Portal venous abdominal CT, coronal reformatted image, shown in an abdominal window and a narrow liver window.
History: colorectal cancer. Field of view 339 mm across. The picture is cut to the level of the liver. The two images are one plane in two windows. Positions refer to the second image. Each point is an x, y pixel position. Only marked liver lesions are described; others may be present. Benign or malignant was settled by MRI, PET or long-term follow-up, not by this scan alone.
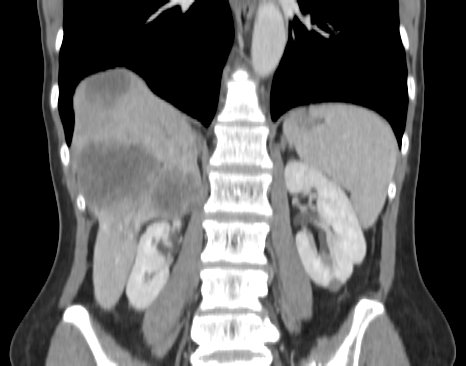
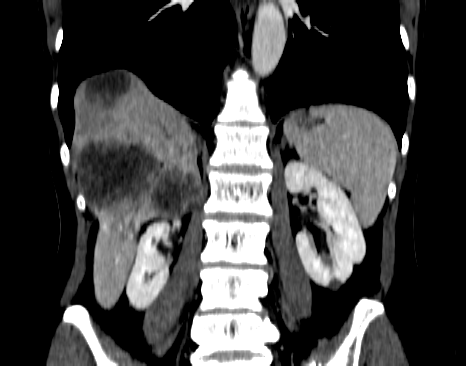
This plane shows two marked areas that are joined on neighboring planes. (1) 89 by 57 mm heterogeneous lesion in the right lobe, at (106, 174). (2) Hypoattenuating lesion, 32 by 20 mm, in the right lobe, subcapsular, at (107, 85). Part 1 measures mostly 25 to 55 HU, relative to about 95 HU in the background liver. On further imaging or long-term follow-up, the lesion proved malignant.